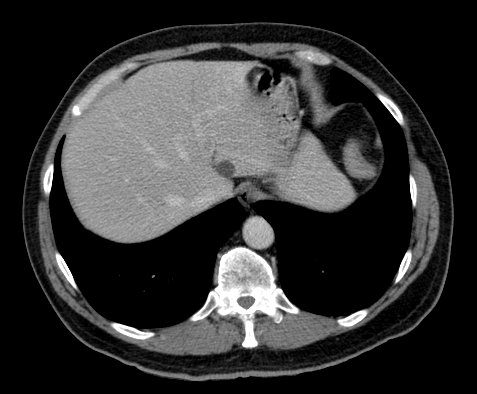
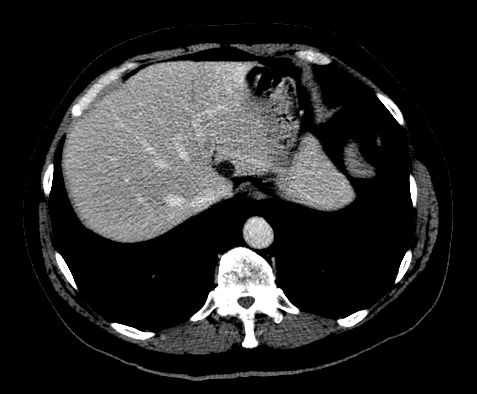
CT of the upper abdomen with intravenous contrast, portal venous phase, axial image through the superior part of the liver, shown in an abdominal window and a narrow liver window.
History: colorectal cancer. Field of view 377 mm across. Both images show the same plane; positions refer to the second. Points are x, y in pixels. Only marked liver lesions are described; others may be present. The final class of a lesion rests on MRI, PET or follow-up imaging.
Rounded markedly hypoattenuating focal lesion in the left hepatic lobe, about 15 by 13 mm. It has about 90 HU lower attenuation than the background liver (0 versus 90 HU). It is well circumscribed. Position: (225, 168). It proved to be benign.